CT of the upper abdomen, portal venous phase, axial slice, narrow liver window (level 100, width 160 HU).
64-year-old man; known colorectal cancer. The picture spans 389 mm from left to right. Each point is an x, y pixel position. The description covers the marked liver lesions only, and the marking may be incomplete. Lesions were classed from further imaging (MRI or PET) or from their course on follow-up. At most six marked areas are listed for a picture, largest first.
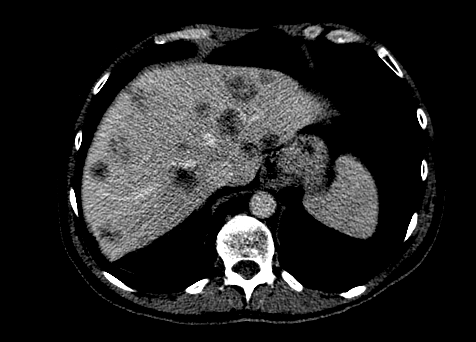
- Findings: This slice shows nine marked areas in the liver. Areas 3 and 4 are parts of one outlined lesion. (1) 3.9 x 2.4 cm hypoattenuating mass in the left hepatic lobe, at (241, 88). (2) 2.7 x 2.1 cm heterogeneous lesion in the liver, mostly 25 to 65 HU, at (184, 179). (3) Rounded heterogeneous lesion, 2.4 x 2.1 cm, mostly 45 to 75 HU, in the left liver lobe, at (230, 123). (4) Heterogeneous mass, 3.4 x 1.7 cm, mostly 35 to 70 HU, mostly in the left hepatic lobe, at (251, 151). (5) 2.2 x 1.4 cm heterogeneous lesion in the right hepatic lobe, mostly 55 to 85 HU, at (106, 232). (6) 1.8 x 1.3 cm ovoid hypoattenuating focal lesion in the right lobe, at (136, 97).
- Appearance: Area 1 measures about 75 HU relative to about 100 HU in the background liver.
- Impression: Multiple liver lesions in both lobes, up to 3.9 cm here.
- Outcome: On further imaging or long-term follow-up, all of them proved benign.